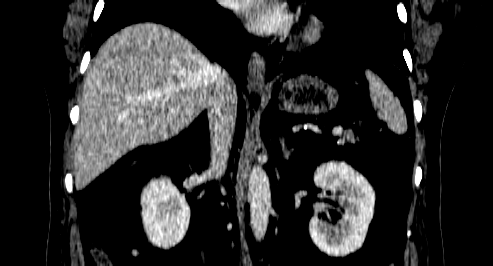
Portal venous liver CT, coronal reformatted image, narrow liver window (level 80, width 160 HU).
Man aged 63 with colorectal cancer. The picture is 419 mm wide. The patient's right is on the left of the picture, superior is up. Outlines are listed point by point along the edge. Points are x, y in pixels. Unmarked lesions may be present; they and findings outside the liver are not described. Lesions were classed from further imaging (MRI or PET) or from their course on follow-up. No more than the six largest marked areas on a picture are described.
FINDINGS: No focal liver lesion is marked on this plane. Liver attenuation is about 90 HU.